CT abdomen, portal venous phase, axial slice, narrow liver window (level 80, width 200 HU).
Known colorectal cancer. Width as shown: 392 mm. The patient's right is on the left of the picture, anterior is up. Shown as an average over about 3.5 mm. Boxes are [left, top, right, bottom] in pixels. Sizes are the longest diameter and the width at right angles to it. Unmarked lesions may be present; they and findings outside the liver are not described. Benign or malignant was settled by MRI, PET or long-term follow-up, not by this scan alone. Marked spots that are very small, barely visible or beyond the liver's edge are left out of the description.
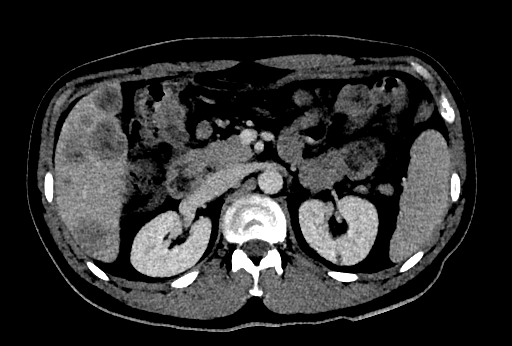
At least six marked areas are seen in the liver on this slice. Some of them are parts of one outlined lesion. (1) 32 x 26 mm hypoattenuating mass in the right liver lobe, within [89, 121, 122, 160]. (2) Round hypoattenuating lesion, 29 x 27 mm, in the right liver lobe, posteriorly, within [73, 219, 108, 254]. (3) 22 x 21 mm round hypoattenuating lesion in the right hepatic lobe, anteriorly, subcapsular, within [94, 85, 120, 113]. (4) Round heterogeneous lesion, 18 x 16 mm, mostly 40 to 65 HU, in the right hepatic lobe, within [64, 141, 85, 163]. (5) 10 x 8 mm hypoattenuating lesion in the right liver lobe, within [80, 116, 92, 126]. (6) 8 mm hypoattenuating lesion in the right lobe, within [62, 176, 71, 185]. Area 1's attenuation is about 50 HU; the background liver is about 80 HU. All of them were classed as malignant.